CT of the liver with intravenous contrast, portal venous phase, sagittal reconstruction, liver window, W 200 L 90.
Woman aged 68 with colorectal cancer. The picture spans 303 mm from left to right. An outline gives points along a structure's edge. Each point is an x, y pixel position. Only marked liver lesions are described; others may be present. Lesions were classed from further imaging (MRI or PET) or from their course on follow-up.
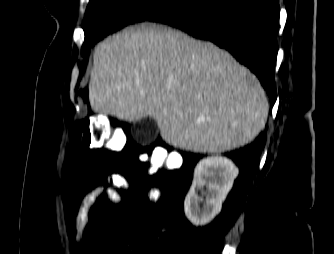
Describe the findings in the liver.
No liver lesion is outlined on this plane. The liver measures about 100 HU.